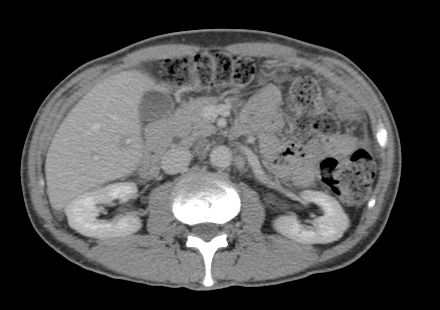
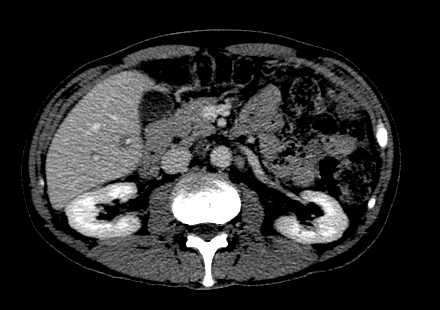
Abdominal CT with intravenous contrast, portal venous phase, axial slice, shown in an abdominal window and a narrow liver window.
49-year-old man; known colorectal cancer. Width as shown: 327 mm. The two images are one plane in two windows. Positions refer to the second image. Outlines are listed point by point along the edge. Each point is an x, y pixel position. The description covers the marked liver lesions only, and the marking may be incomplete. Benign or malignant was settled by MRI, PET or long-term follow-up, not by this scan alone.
Liver: A mildly hypoattenuating lesion is seen in the right liver lobe; it measures about 11 x 10 mm on this slice. It measures about 80 HU relative to about 95 HU in the background liver. Its outline runs through (123, 135) (128, 136) (133, 141) (131, 146) (122, 147) (120, 145) (120, 137).
Conclusion: Mildly hypoattenuating lesion of 11 mm in the right liver lobe.
Outcome: It proved malignant.